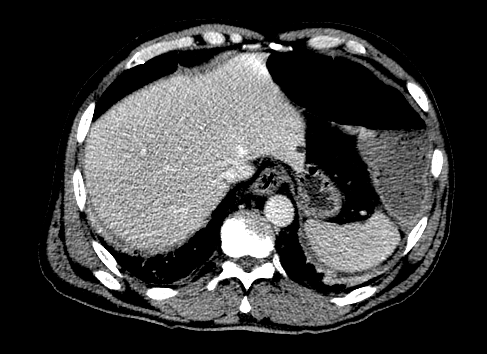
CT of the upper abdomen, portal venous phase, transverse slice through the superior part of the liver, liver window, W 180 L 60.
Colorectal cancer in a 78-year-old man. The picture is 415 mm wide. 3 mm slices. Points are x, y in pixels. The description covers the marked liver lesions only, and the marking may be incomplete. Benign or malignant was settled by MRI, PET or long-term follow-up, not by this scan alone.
This slice shows a hypoattenuating lesion of about 9 mm in the left lobe, subcapsular. It is too small to characterize on this CT alone. Location on the image: (299, 148). It was classed as benign on MRI, PET or follow-up.